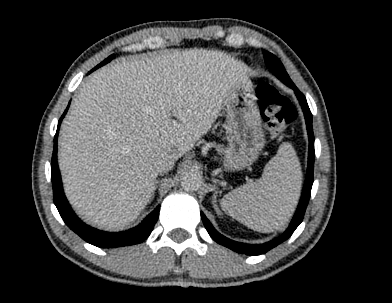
Contrast-enhanced CT of the liver, three planes through one lesion, abdominal window (level 50, width 350 HU).
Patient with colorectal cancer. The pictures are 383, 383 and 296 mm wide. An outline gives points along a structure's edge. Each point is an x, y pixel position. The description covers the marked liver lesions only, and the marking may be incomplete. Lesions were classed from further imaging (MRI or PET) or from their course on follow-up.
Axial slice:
There is a hypoattenuating lesion in the liver, measuring about 16 by 14 mm. It has about 30 HU lower attenuation than the background liver (55 versus 85 HU). Its outline runs through (172, 143) (178, 144) (180, 149) (180, 154) (175, 156) (167, 156) (165, 155) (165, 151) (168, 146).
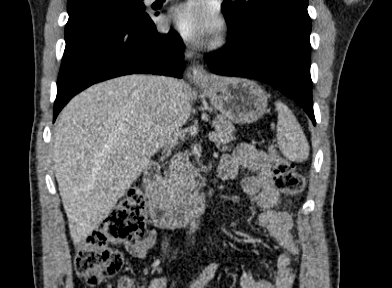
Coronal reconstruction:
15 by 9 mm. Its edge follows (166, 114) (178, 114) (180, 115) (180, 119) (178, 119) (177, 121) (168, 121) (167, 119) (168, 117) (166, 116).
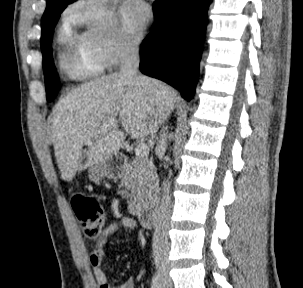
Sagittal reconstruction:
16 by 9 mm. Outline: (143, 114) (156, 114) (156, 117) (153, 121) (143, 121) (142, 120).
Impression: The lesion has a longest axial diameter of 17 mm over all slices and a craniocaudal extent of 8 mm; its volume is about 1.2 mL.
Outcome: It proved malignant.